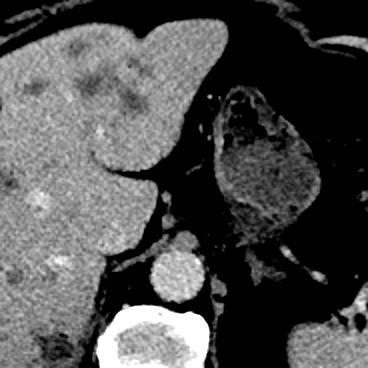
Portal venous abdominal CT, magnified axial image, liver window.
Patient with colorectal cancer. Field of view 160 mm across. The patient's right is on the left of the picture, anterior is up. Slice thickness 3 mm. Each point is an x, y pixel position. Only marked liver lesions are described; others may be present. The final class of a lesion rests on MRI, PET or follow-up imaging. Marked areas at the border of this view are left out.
Liver: This slice shows at least five marked areas in the liver. Areas 1 and 3 are parts of one outlined lesion. (1) Hypoattenuating mass lesion, 34 x 17 mm, in the left hepatic lobe, at (106, 82). (2) Rounded hypoattenuating focal lesion, 11 x 10 mm, about 55 HU, in the left lobe, at (76, 49). (3) Hypoattenuating focal lesion, 13 x 7 mm, about 55 HU, in the left lobe, at (132, 63). (4) 7 mm hypoattenuating lesion in the right lobe, at (16, 277). (5) Hypoattenuating lesion, 7 x 5 mm, in the liver, at (37, 88). Areas 4 and 5 are too small to characterize. Area 1 has about 35 HU lower attenuation than the background liver (50 versus 85 HU).
Summary: Multiple liver lesions in both lobes, up to 34 mm here. All are hypoattenuating to the liver.
Result of further work-up: Those listed proved malignant.